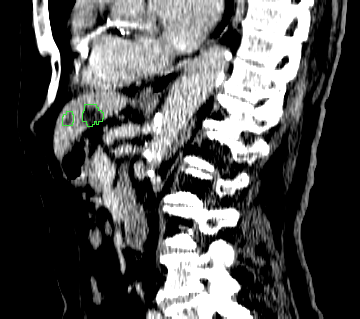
CT abdomen with intravenous contrast, portal venous phase, sagittal reformat, narrow liver window (level 70, width 150 HU).
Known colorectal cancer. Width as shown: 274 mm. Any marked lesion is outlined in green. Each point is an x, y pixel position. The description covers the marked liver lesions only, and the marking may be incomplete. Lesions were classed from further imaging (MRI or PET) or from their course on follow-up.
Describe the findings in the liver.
Two focal liver lesions are marked on this plane. (1) Markedly hypoattenuating lesion, 16 x 15 mm, in the left liver lobe, subcapsular, at (91, 113). (2) 9 x 6 mm hypoattenuating lesion in the left lobe, at (67, 120). Lesion 2 is too small to characterize on this CT alone.
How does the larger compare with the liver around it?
Lesion 1's attenuation is about 15 HU; the adjacent liver is about 85 HU. Its margin is well defined.
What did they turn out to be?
Both were classed as benign on MRI, PET or follow-up.